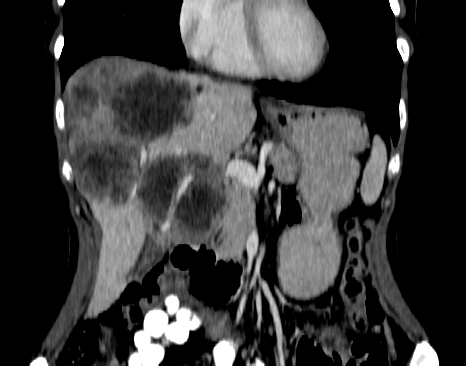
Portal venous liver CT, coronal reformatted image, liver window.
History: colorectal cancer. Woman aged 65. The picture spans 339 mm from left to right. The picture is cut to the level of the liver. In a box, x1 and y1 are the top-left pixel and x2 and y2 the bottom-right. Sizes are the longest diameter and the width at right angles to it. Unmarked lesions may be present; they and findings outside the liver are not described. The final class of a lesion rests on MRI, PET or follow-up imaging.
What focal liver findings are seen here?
This plane shows four marked areas in the liver.
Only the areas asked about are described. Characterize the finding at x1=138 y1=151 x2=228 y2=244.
Heterogeneous mass lesion in the liver, about 72 x 64 mm. Most of it measures between 30 and 70 HU, relative to about 105 HU in the background liver. Its center has lower attenuation than its periphery. It proved malignant.
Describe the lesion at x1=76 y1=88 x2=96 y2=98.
Hypoattenuating lesion in the right lobe, about 17 x 8 mm. It measures about 40 HU relative to about 75 HU in the adjacent liver. It proved malignant.
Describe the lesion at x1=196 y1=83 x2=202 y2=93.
Hypoattenuating lesion in the liver, about 8 x 4 mm. It is too small to characterize on this CT alone. It was classed as benign on MRI, PET or follow-up.